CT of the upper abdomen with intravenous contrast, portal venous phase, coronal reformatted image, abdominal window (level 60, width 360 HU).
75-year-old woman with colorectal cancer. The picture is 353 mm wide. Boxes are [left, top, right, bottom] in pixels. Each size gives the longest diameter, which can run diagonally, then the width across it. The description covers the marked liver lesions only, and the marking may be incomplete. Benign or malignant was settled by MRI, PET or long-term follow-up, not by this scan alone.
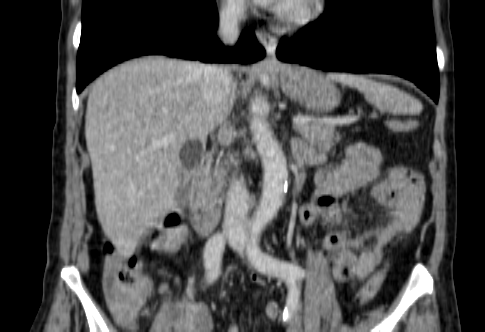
There is a markedly hypoattenuating lesion in the liver, measuring about 2.2 x 1.8 cm. It has about 85 HU lower attenuation than the background liver (5 versus 90 HU). Its margin is well defined. It lies within [181, 140, 206, 166]. MRI, PET or follow-up imaging showed it to be benign.